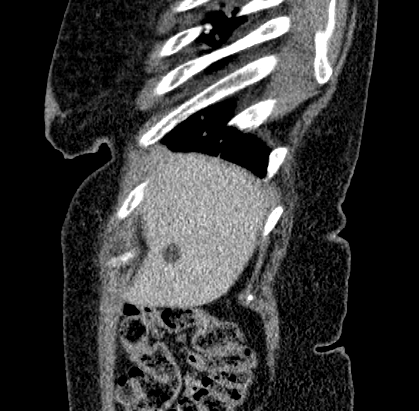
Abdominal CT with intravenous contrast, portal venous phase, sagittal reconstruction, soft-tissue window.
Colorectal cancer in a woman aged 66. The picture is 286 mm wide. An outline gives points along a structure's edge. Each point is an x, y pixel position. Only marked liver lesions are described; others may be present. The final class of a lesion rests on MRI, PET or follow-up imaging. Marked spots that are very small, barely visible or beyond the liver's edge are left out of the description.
Description: There is a round markedly hypoattenuating lesion in the right liver lobe, inferiorly, measuring about 15 x 13 mm. Its attenuation is about 0 HU; the background liver is about 100 HU. Its margin is well defined. Its edge follows (166, 243) (177, 244) (177, 246) (180, 247) (179, 258) (175, 262) (163, 261) (161, 257) (162, 249).
Summary: Round markedly hypoattenuating lesion of 15 mm in the right liver lobe.
Outcome: It was classed as benign on MRI, PET or follow-up.